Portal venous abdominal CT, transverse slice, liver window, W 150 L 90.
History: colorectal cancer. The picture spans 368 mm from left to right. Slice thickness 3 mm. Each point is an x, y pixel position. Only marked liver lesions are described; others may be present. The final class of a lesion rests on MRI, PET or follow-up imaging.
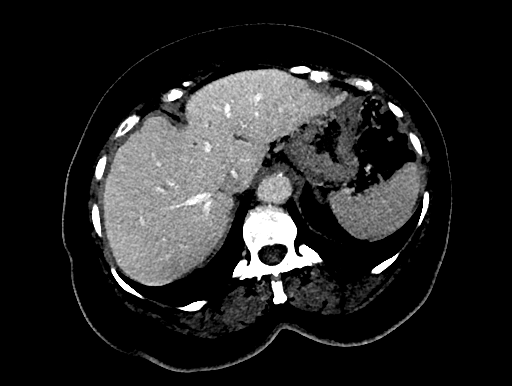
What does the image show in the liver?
There is a hypoattenuating focal lesion in the liver, measuring about 4 mm.
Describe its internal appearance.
It is under 1 cm, too small to characterize on CT.
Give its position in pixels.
Position: (194, 143).
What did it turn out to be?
MRI, PET or follow-up imaging showed it to be benign.